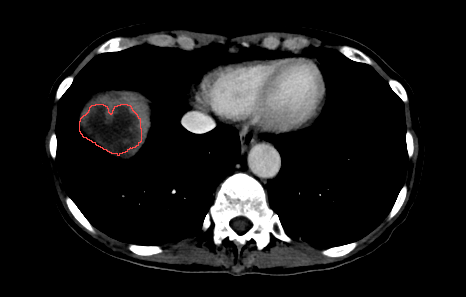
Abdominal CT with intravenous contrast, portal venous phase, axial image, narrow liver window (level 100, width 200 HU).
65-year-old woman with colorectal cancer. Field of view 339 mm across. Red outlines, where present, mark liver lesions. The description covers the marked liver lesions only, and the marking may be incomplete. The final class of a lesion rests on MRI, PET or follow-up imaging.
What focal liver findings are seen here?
This slice shows a hypoattenuating lesion of about 46 x 36 mm in the right lobe, subcapsular. This is a slice through the superior margin of the lesion.
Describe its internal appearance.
It measures about 25 HU relative to about 125 HU in the background liver.
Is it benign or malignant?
It proved malignant.